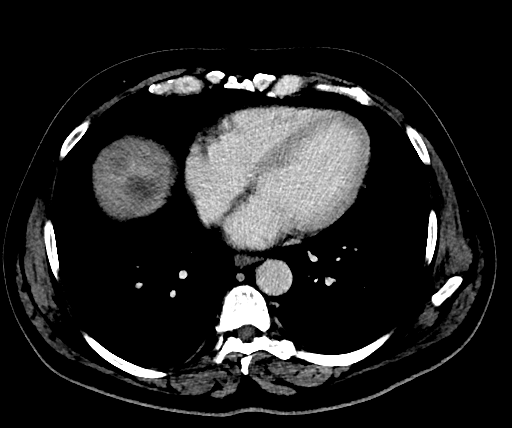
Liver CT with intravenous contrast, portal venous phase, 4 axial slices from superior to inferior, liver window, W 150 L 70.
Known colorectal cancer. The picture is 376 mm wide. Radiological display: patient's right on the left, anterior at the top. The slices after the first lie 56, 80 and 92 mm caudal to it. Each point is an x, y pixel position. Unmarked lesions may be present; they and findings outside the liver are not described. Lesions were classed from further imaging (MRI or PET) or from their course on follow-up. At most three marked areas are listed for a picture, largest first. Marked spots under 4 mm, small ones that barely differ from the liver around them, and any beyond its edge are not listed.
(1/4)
A hypoattenuating focal lesion is seen in the liver; it measures about 24 x 18 mm on this slice. It has about 25 HU lower attenuation than the adjacent liver (40 versus 65 HU). It proved to be malignant.
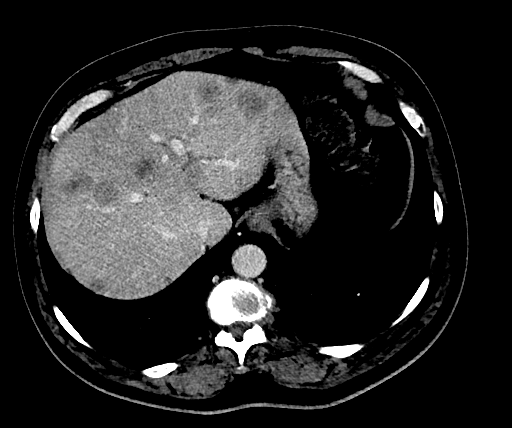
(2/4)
Five marked liver lesions are seen on this slice. (1) 21 x 16 mm mildly hypoattenuating lesion in the left lobe, at (250, 103). (2) 23 x 14 mm mildly hypoattenuating lesion in the right liver lobe, at (82, 183). (3) Rounded mildly hypoattenuating lesion, 19 x 16 mm, in the right liver lobe, at (104, 192). Lesion 1 measures about 60 HU relative to about 75 HU in the background liver. All of them proved to be malignant.
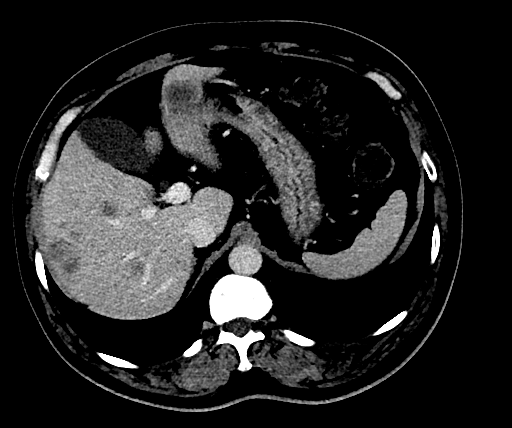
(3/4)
At least five marked liver lesions are seen on this slice. (1) 25 x 25 mm hypoattenuating focal lesion in the liver, at (182, 97). (2) 30 x 21 mm oval mildly hypoattenuating lesion in the right lobe, posteriorly, at (61, 250). (3) Oval hypoattenuating lesion, 13 x 10 mm, in the right hepatic lobe, at (110, 209). Lesion 1 has about 25 HU lower attenuation than the adjacent liver (40 versus 65 HU). All of them proved malignant.
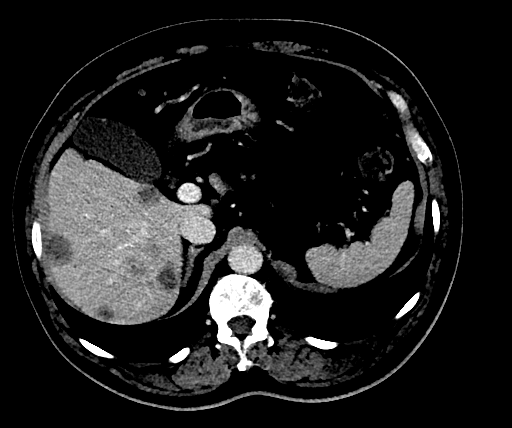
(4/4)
Six focal liver lesions are marked on this slice. (1) Hypoattenuating lesion, 26 x 20 mm, in the right hepatic lobe, at (60, 253). (2) Hypoattenuating focal lesion, 20 x 14 mm, in the right lobe, posteriorly, at (166, 277). (3) 18 x 13 mm oval hypoattenuating lesion in the right lobe, subcapsular, at (148, 193). Lesion 1's attenuation is about 50 HU; the background liver is about 85 HU. All of them proved to be malignant.
IMPRESSION: Disseminated liver lesions, more than 15 in both lobes. Over all its slices, the largest by volume spans 29 mm transverse, 60 mm anteroposterior and 48 mm craniocaudal, volume about 14 mL.
Outcome: Both malignant and benign lesions are among them.